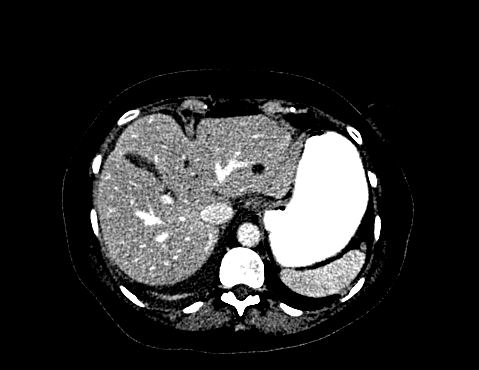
CT abdomen, contrast-enhanced, three planes through one lesion, liver window.
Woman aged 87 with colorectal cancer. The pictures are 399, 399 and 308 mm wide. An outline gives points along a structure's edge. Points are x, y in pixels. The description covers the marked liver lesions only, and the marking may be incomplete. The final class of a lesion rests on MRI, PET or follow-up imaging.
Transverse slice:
An ovoid markedly hypoattenuating lesion is seen in the left lobe; it measures about 1.3 x 1.0 cm on this slice. It measures about 10 HU relative to about 100 HU in the background liver. It is well defined. Outline: 257,162 265,165 266,167 263,172 259,174 254,174 252,173 251,170 253,165.
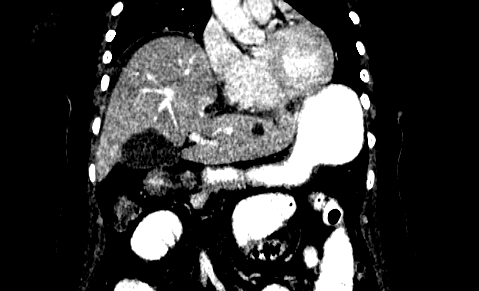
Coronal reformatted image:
1.2 x 1.1 cm. Its outline runs through 254,124 262,124 262,127 265,129 264,135 251,135 251,131.
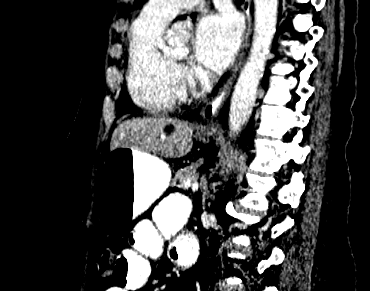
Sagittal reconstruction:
1.1 x 1.0 cm. Outline: 166,124 174,125 174,130 171,133 171,135 164,135 163,127.
Conclusion: Over all slices, the lesion is 1.3 x 1.2 x 1.0 cm in extent (transverse x anteroposterior x craniocaudal), about 0.72 mL.
Outcome: It proved benign.